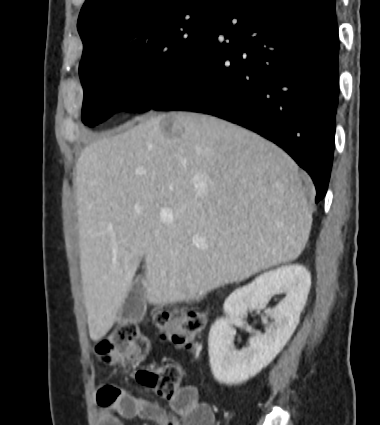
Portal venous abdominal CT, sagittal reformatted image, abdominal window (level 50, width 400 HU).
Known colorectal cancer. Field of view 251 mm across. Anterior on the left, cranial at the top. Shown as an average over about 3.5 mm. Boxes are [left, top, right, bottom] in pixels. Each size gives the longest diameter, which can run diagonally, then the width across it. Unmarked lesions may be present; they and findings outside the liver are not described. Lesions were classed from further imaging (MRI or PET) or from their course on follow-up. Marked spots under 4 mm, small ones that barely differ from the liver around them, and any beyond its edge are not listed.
- Findings: A heterogeneous focal lesion is seen in the right lobe, subcapsular; it measures about 19 x 15 mm on this plane.
- Appearance: Most of it measures between 50 and 85 HU, relative to about 100 HU in the background liver.
- Position: It lies within [158, 115, 185, 137].
- Impression: Heterogeneous focal lesion in the right lobe, 19 mm on this plane.
- Outcome: Malignant lesion.